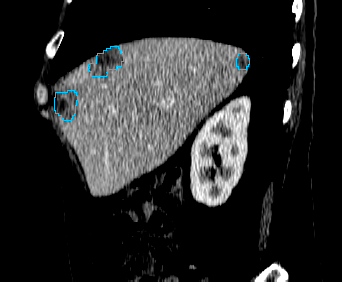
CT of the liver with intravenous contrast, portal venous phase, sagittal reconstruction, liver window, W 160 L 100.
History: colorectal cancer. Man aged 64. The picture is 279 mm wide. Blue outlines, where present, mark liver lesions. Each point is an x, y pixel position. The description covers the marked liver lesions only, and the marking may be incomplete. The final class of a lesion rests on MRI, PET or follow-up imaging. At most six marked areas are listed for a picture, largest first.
{"findings": "Three marked liver lesions are seen on this plane. (1) Heterogeneous lesion, 32 x 20 mm, mostly in the right hepatic lobe, subcapsular, at (111, 58). (2) 24 x 18 mm heterogeneous lesion in the liver, mostly 35 to 80 HU, at (65, 103). (3) 13 x 10 mm hypoattenuating focal lesion in the right lobe, subcapsular, about 60 HU, at (242, 61).", "appearance": "Lesion 1 measures mostly 45 to 80 HU, relative to about 105 HU in the background liver.", "impression": "Multiple liver lesions, up to 32 mm here.", "outcome": "MRI, PET or follow-up imaging showed all of them to be benign."}